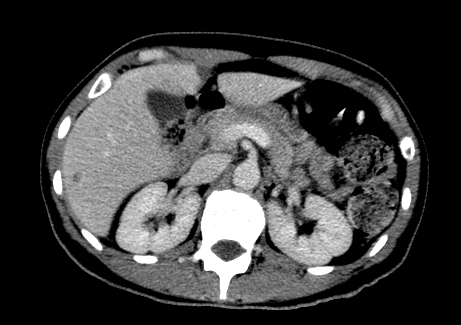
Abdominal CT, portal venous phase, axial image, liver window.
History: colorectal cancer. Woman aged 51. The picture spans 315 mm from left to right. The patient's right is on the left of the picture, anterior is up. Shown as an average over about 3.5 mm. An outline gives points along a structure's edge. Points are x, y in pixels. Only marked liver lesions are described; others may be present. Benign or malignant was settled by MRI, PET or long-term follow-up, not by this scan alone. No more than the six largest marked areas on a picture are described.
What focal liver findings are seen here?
Two focal liver lesions are marked on this slice. (1) Oval hypoattenuating focal lesion, 10 x 8 mm, in the left lobe, with the slice passing through its inferior margin, outline 198,65 204,66 209,70 205,77 197,73 195,68. (2) 7 mm hypoattenuating lesion in the right lobe, outline 75,172 79,175 79,179 75,182 72,181 72,175. Lesion 2 is too small to characterize on this CT alone.
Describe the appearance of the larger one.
Lesion 1's attenuation is about 45 HU; the adjacent liver is about 80 HU.
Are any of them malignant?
MRI, PET or follow-up imaging showed both to be benign.